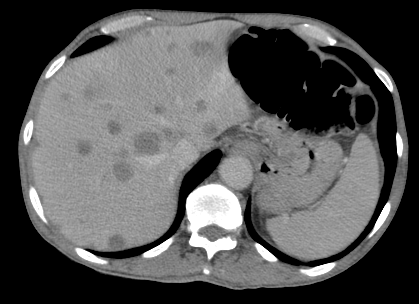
CT abdomen with intravenous contrast, portal venous phase, 6 axial slices from superior to inferior, abdominal window (level 50, width 400 HU).
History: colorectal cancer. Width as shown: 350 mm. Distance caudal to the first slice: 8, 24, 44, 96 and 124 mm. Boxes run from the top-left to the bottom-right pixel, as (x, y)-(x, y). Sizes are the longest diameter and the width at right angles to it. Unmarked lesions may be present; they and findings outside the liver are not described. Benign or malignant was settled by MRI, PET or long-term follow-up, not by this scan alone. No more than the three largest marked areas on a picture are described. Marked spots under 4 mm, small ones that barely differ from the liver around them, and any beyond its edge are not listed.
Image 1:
This slice shows many marked lesions scattered through the liver. (1) 25 x 23 mm round hypoattenuating focal lesion in the liver, within (132, 132)-(160, 156). (2) 28 x 18 mm heterogeneous lesion in the right lobe, mostly 40 to 70 HU, within (113, 149)-(133, 181). (3) Oval hypoattenuating lesion, 22 x 14 mm, in the left lobe, within (190, 40)-(215, 57). Lesion 1 measures about 45 HU relative to about 90 HU in the background liver. Those listed proved to be malignant.
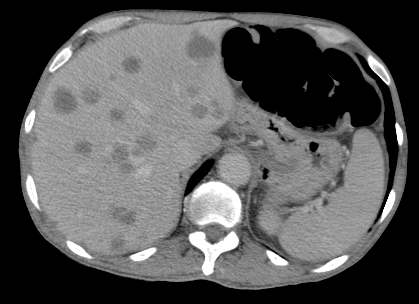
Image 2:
Numerous liver lesions are marked on this slice. (1) 27 x 24 mm hypoattenuating lesion in the left liver lobe, within (186, 30)-(216, 61). (2) Hypoattenuating lesion, 24 x 19 mm, in the right lobe, within (53, 88)-(77, 113). (3) Heterogeneous lesion, 24 x 15 mm, mostly 30 to 55 HU, in the right lobe, within (110, 205)-(135, 225). Lesion 1 measures about 35 HU relative to about 90 HU in the background liver. All of them proved malignant.
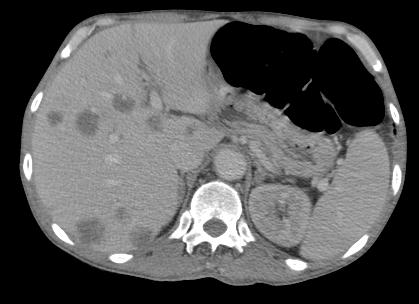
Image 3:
At least eight marked areas are seen in the liver on this slice. Some of them are parts of one outlined lesion. (1) 27 x 26 mm rounded heterogeneous lesion in the right liver lobe, within (76, 218)-(106, 245). (2) 22 x 20 mm round hypoattenuating lesion in the right liver lobe, within (76, 111)-(99, 135). (3) 20 x 15 mm hypoattenuating lesion in the right liver lobe, within (113, 94)-(134, 113). Area 1 measures mostly 25 to 50 HU, relative to about 85 HU in the background liver. All of them were classed as malignant.
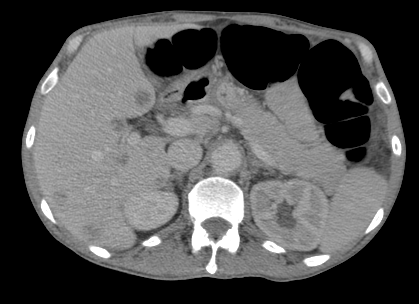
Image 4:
At least five marked liver lesions are seen on this slice. (1) Round hypoattenuating lesion, 16 x 15 mm, in the liver, within (134, 89)-(151, 107). (2) Hypoattenuating focal lesion, 11 x 9 mm, in the right liver lobe, within (113, 119)-(124, 131). (3) Oval hypoattenuating lesion, 10 x 8 mm, in the right liver lobe, within (117, 155)-(128, 163). Lesion 1 measures about 40 HU relative to about 85 HU in the background liver. All of them proved to be malignant.
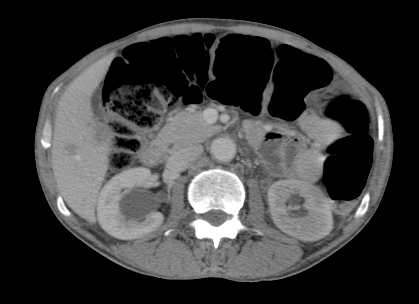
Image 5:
Two marked liver lesions are seen on this slice. (1) Hypoattenuating lesion, 12 x 10 mm, in the right lobe, with the slice passing through its inferior margin, within (96, 127)-(109, 140). (2) Rounded hypoattenuating lesion, 11 x 10 mm, in the right hepatic lobe, within (66, 143)-(78, 154). Lesion 1 has about 25 HU lower attenuation than the adjacent liver (50 versus 75 HU). Both were classed as malignant.
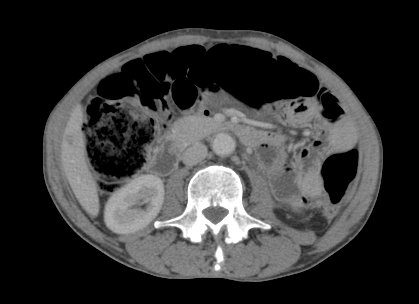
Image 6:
A hypoattenuating lesion is seen in the right lobe; it measures about 9 x 6 mm on this slice. This slice passes through the superior margin of the lesion. Its bounding box is (67, 135)-(73, 144). It proved to be malignant.
Conclusion: Disseminated liver lesions, more than 15 in both lobes. The largest has a longest axial diameter of 50 mm over all slices and a craniocaudal extent of 32 mm; its volume is about 14 mL.
Outcome: Both malignant and benign lesions are among them.